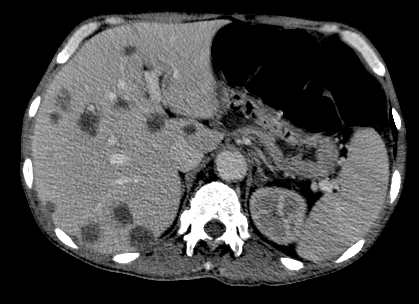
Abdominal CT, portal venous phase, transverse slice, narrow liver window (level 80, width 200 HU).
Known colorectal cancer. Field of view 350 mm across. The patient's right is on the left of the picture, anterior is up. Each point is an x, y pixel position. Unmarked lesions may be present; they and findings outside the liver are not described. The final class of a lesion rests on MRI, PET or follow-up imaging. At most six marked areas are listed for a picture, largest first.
11 marked areas are seen in the liver on this slice. Areas 1 and 4 join outside this slice. (1) 2.1 x 2.0 cm hypoattenuating focal lesion in the right lobe, at (141, 237). (2) 2.2 x 1.8 cm hypoattenuating lesion in the right hepatic lobe, about 45 HU, at (91, 233). (3) Rounded hypoattenuating focal lesion, 2.0 x 1.8 cm, about 35 HU, in the right lobe, at (88, 122). (4) Hypoattenuating lesion, 1.9 x 1.6 cm, about 30 HU, in the right hepatic lobe, at (121, 214). (5) Hypoattenuating lesion, 1.7 x 1.6 cm, about 40 HU, in the liver, at (156, 122). (6) 1.5 x 1.2 cm hypoattenuating lesion in the right hepatic lobe, about 45 HU, at (121, 104). Area 1 measures about 35 HU relative to about 85 HU in the background liver. MRI, PET or follow-up imaging showed all of them to be malignant.